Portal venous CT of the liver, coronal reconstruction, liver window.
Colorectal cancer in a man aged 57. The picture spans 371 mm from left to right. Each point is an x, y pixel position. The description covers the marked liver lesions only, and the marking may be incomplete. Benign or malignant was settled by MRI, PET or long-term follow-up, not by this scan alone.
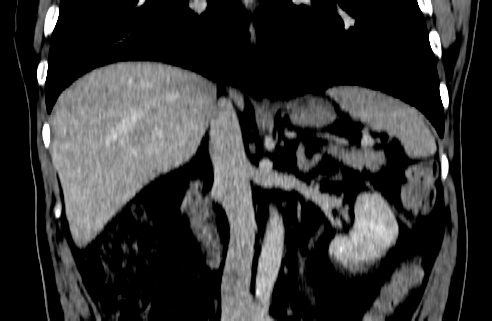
- Findings: No focal liver lesion is marked on this plane.